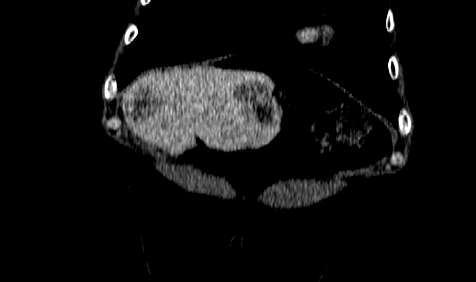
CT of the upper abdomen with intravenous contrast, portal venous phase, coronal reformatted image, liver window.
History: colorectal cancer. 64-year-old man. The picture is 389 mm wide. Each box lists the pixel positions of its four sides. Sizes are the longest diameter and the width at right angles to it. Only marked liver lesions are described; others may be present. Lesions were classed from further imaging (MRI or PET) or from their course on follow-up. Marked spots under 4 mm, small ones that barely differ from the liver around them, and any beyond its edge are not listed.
Findings: At least two marked liver lesions are seen on this plane. (1) Heterogeneous lesion, 48 x 30 mm, in the left lobe, within left=235, top=78, right=281, bottom=126. (2) 30 x 24 mm hypoattenuating mass lesion in the liver, about 70 HU, within left=128, top=88, right=160, bottom=119. Lesion 1 measures mostly 35 to 85 HU, relative to about 105 HU in the background liver.
IMPRESSION: Multiple liver lesions, up to 48 mm here.
Outcome: Both were classed as benign on MRI, PET or follow-up.